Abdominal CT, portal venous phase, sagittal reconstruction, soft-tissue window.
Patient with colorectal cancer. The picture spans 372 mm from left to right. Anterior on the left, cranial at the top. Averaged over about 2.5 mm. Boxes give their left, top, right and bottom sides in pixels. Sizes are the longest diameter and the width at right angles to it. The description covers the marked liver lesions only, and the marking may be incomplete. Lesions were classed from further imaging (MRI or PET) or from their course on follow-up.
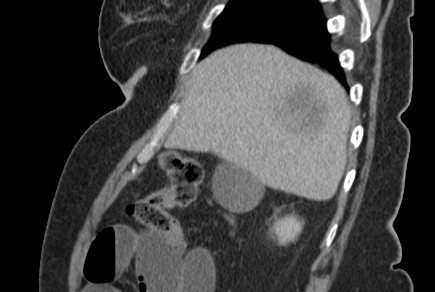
Findings: There is a heterogeneous lesion in the right liver lobe, measuring about 51 by 48 mm. Its attenuation varies from about 40 to 65 HU, relative to about 85 HU in the background liver. Its bounding box is left=273, top=81, right=328, bottom=138.
Conclusion: Heterogeneous lesion of 51 mm in the right liver lobe.
Outcome: On further imaging or long-term follow-up, it proved benign.